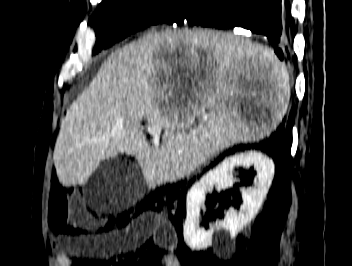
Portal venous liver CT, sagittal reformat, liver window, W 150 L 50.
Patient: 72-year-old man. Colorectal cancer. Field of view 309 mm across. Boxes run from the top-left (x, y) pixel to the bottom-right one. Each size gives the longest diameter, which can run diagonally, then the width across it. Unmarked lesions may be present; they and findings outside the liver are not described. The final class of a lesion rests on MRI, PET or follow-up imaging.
Description: A heterogeneous mass is seen in the right lobe; it measures about 127 x 93 mm on this plane. It measures mostly 25 to 55 HU, relative to about 70 HU in the background liver. Location on the image: (147, 39) to (284, 140).
IMPRESSION: Heterogeneous mass of 127 mm in the right lobe.
Outcome: Malignant.